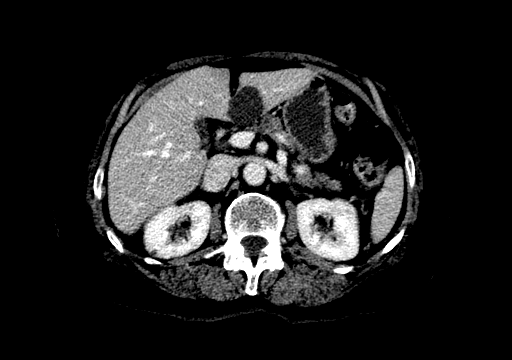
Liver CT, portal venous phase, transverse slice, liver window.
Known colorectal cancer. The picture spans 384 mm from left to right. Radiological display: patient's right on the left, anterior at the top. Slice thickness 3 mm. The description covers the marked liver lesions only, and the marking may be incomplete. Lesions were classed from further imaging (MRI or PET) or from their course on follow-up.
- Findings: This slice shows a rounded markedly hypoattenuating focal lesion of about 29 by 26 mm in the liver.
- Appearance: It measures about 10 HU relative to about 100 HU in the background liver. Its margin is well defined.
- Impression: Rounded markedly hypoattenuating focal lesion in the liver, up to 29 mm here.
- Outcome: Benign.